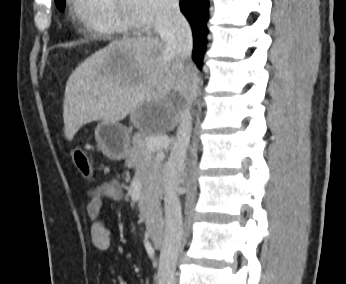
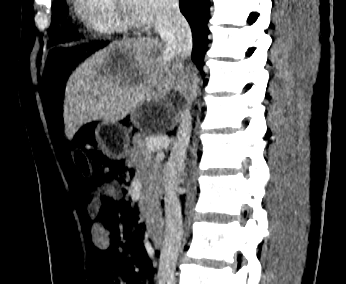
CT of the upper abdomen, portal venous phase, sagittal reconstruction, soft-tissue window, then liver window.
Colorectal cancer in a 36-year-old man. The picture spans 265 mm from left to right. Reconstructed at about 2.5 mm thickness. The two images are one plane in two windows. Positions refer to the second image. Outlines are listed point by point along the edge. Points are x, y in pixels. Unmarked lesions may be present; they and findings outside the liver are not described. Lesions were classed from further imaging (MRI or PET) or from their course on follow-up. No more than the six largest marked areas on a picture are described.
Findings: This plane shows three marked liver lesions. (1) Hypoattenuating mass, 42 x 28 mm, in the liver, outline 170,89 177,89 184,97 184,104 182,109 179,109 177,111 173,124 169,128 161,129 160,132 153,132 152,129 143,128 135,118 135,114 138,107 144,102 149,102 150,99 158,99 159,97 164,97. (2) 36 x 29 mm hypoattenuating lesion in the liver, about 55 HU, with the plane passing through its right margin, outline 116,47 120,47 121,49 129,49 134,52 135,57 138,60 139,65 143,67 143,71 145,74 142,81 135,82 134,85 128,85 127,82 121,82 119,74 99,73 99,67 106,62 109,52 115,49. (3) 9 x 7 mm hypoattenuating lesion in the liver, outline 152,47 158,47 161,50 160,54 151,55 150,50. Lesion 1 has about 60 HU lower attenuation than the background liver (30 versus 90 HU).
Conclusion: Three liver lesions, the largest 42 mm on this plane. All are hypoattenuating to the liver.
Final class: All of them proved malignant.